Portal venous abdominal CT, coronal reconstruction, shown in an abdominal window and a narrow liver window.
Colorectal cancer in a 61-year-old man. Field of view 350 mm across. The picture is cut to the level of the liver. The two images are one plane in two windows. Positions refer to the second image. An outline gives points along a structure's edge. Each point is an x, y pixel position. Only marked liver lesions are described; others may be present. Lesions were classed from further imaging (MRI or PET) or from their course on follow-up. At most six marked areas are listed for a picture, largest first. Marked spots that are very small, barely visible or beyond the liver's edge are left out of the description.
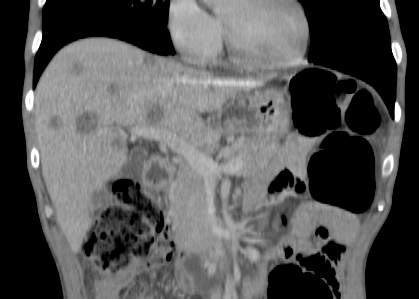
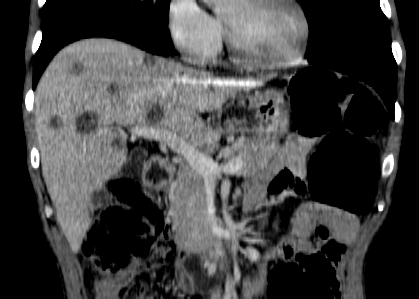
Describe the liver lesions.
This plane shows at least eight marked liver lesions. (1) 23 x 19 mm rounded hypoattenuating lesion in the right lobe, outline (85, 110) (94, 110) (95, 112) (98, 112) (99, 115) (98, 126) (95, 129) (95, 131) (93, 131) (92, 133) (79, 133) (76, 128) (77, 117) (80, 114) (80, 112) (84, 112). (2) 22 x 16 mm oval hypoattenuating lesion in the liver, outline (154, 100) (158, 100) (158, 102) (163, 105) (165, 112) (159, 126) (151, 126) (151, 124) (147, 119) (146, 114) (148, 105) (150, 103) (153, 103). (3) 13 x 11 mm rounded hypoattenuating lesion in the right hepatic lobe, outline (51, 115) (59, 115) (60, 119) (62, 120) (61, 126) (49, 126) (48, 120) (50, 119). (4) 14 x 9 mm hypoattenuating focal lesion in the right liver lobe, outline (108, 84) (118, 84) (116, 99) (114, 99) (112, 93) (108, 90) (107, 88). (5) 10 x 10 mm round hypoattenuating focal lesion in the right hepatic lobe, with the plane passing through its anterior margin, outline (73, 62) (82, 62) (81, 71) (79, 71) (78, 73) (73, 71) (72, 68). (6) 11 x 9 mm round hypoattenuating lesion in the liver, subcapsular, outline (144, 55) (154, 55) (155, 61) (153, 62) (153, 64) (146, 64) (146, 62) (144, 61).
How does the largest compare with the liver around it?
Lesion 1 measures about 35 HU relative to about 90 HU in the background liver. It is well circumscribed.
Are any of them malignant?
All of them were classed as malignant on MRI, PET or follow-up.